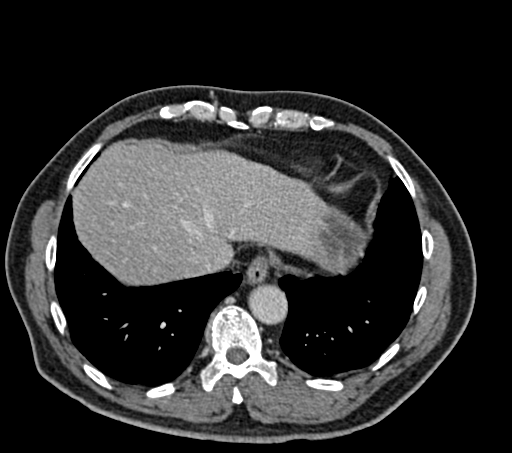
Liver CT with intravenous contrast, portal venous phase, 5 axial slices from superior to inferior, soft-tissue window.
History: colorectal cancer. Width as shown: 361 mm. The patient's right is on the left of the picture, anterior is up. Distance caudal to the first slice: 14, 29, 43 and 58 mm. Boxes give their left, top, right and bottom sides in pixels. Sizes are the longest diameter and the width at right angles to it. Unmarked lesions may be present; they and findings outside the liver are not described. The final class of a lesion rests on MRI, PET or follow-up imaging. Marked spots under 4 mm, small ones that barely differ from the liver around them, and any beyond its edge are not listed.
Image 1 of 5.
No focal liver lesion is marked on this slice.
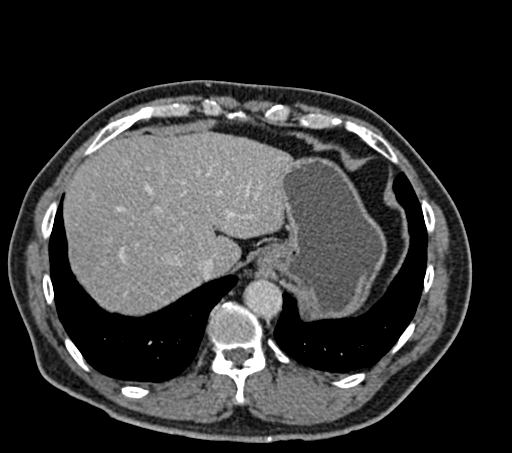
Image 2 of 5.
No focal liver lesion is marked on this slice.
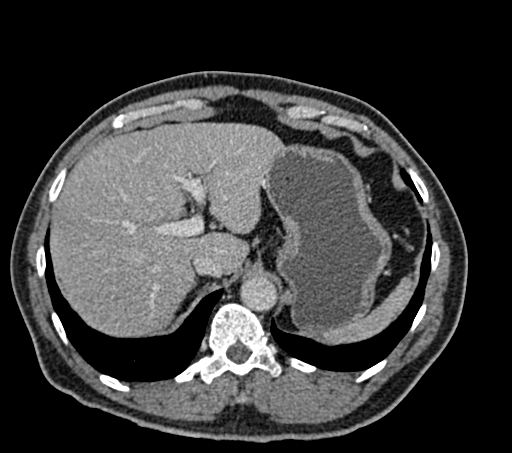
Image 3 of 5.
No focal lesion was marked in the liver shown.
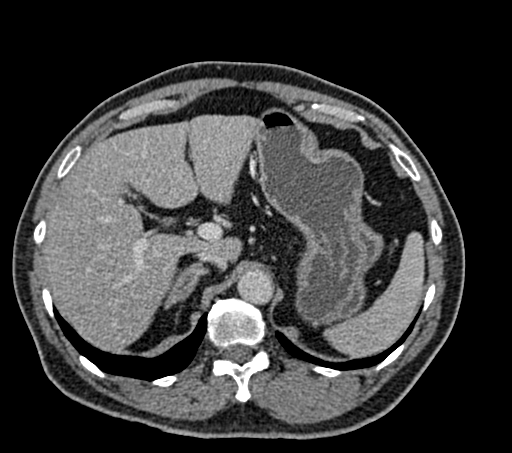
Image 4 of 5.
No liver lesion is outlined on this slice.
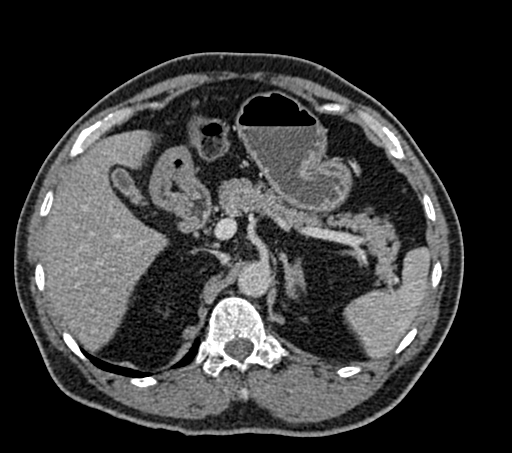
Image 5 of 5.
No focal lesion was marked in the liver shown.
Conclusion: No focal liver lesion is marked in this scan.